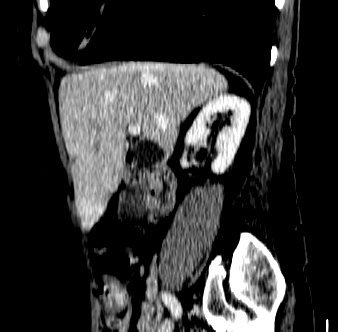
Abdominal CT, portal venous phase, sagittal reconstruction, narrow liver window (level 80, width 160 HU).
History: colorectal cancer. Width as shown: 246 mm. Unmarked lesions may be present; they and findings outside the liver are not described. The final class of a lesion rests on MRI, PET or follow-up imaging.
A round markedly hypoattenuating lesion is seen in the liver; it measures about 2.2 x 2.0 cm on this plane. Its attenuation is about 10 HU; the adjacent liver is about 90 HU. It was classed as benign.